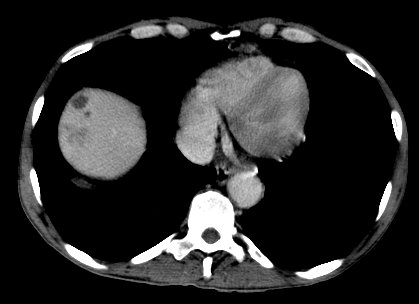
CT of the upper abdomen, portal venous phase, series of 6 axial images, cranial to caudal, liver window, W 200 L 80.
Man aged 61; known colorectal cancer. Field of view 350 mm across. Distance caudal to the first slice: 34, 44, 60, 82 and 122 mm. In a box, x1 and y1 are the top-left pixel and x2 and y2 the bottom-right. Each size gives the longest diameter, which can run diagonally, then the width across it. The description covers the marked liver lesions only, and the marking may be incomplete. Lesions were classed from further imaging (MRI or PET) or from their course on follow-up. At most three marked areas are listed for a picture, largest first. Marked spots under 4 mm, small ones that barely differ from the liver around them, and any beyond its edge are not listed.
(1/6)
Three focal liver lesions are marked on this slice. (1) 2.1 x 1.3 cm mildly hypoattenuating lesion in the right lobe, within x1=64 y1=126 x2=86 y2=144. (2) 1.5 x 1.4 cm rounded hypoattenuating lesion in the right liver lobe, subcapsular, about 35 HU, within x1=71 y1=94 x2=88 y2=110. (3) 0.5 cm hypoattenuating lesion in the right lobe, within x1=85 y1=112 x2=89 y2=116. Lesion 3 is under 1 cm, too small to characterize on CT. Lesion 1 has about 20 HU lower attenuation than the background liver (80 versus 100 HU). All of them proved to be malignant.
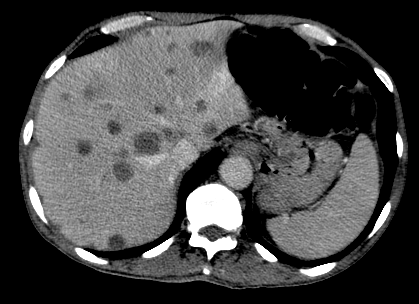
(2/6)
Numerous liver lesions are marked on this slice. (1) Round hypoattenuating lesion, 2.5 x 2.3 cm, in the liver, within x1=132 y1=132 x2=160 y2=156. (2) 2.8 x 1.8 cm heterogeneous lesion in the right lobe, mostly 40 to 70 HU, within x1=113 y1=149 x2=133 y2=181. (3) 2.2 x 1.4 cm oval hypoattenuating focal lesion in the left hepatic lobe, about 50 HU, within x1=190 y1=40 x2=215 y2=57. Lesion 1 has about 45 HU lower attenuation than the background liver (45 versus 90 HU). Those listed proved malignant.
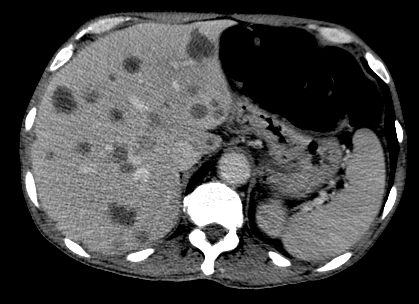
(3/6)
This slice shows many marked lesions scattered through the liver. (1) Hypoattenuating focal lesion, 2.7 x 2.6 cm, in the left lobe, within x1=186 y1=30 x2=216 y2=61. (2) Hypoattenuating lesion, 2.5 x 2.1 cm, about 35 HU, in the right lobe, within x1=52 y1=87 x2=77 y2=114. (3) 2.6 x 1.9 cm hypoattenuating lesion in the right lobe, about 35 HU, within x1=108 y1=203 x2=135 y2=226. Lesion 1 has about 55 HU lower attenuation than the background liver (35 versus 90 HU). All of them proved to be malignant.
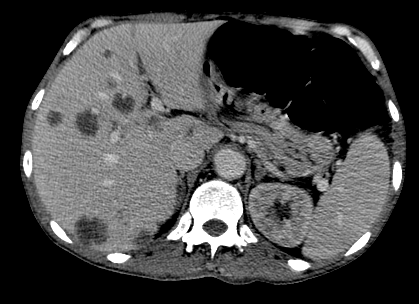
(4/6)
This slice shows nine marked liver lesions. (1) Hypoattenuating focal lesion, 2.9 x 2.7 cm, in the right hepatic lobe, within x1=75 y1=216 x2=107 y2=245. (2) 2.2 x 2.0 cm rounded hypoattenuating lesion in the right lobe, about 35 HU, within x1=76 y1=111 x2=99 y2=136. (3) Hypoattenuating lesion, 1.9 x 1.6 cm, about 30 HU, in the right lobe, within x1=113 y1=94 x2=134 y2=114. Lesion 1's attenuation is about 30 HU; the background liver is about 85 HU. All of them proved to be malignant.
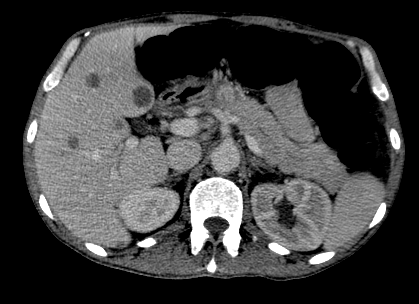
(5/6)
At least three marked liver lesions are seen on this slice. (1) Rounded hypoattenuating lesion, 1.9 x 1.7 cm, in the liver, within x1=133 y1=87 x2=151 y2=108. (2) 1.4 x 1.3 cm hypoattenuating focal lesion in the right lobe, about 45 HU, within x1=85 y1=73 x2=101 y2=88. (3) 1.1 x 1.0 cm round hypoattenuating focal lesion in the right lobe, about 55 HU, within x1=68 y1=136 x2=79 y2=148. Lesion 1 measures about 35 HU relative to about 80 HU in the background liver. All of them proved to be malignant.
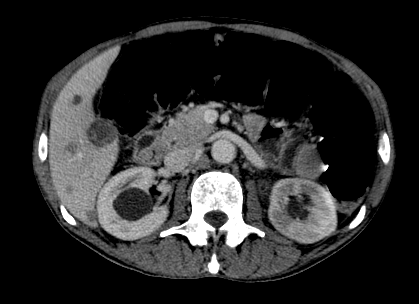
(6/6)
Four marked liver lesions are seen on this slice. (1) Round hypoattenuating focal lesion, 2.6 x 2.2 cm, in the right hepatic lobe, within x1=87 y1=121 x2=116 y2=147. (2) 0.9 cm hypoattenuating lesion in the right hepatic lobe, within x1=73 y1=95 x2=82 y2=105. (3) 0.8 cm hypoattenuating focal lesion in the right liver lobe, within x1=67 y1=144 x2=76 y2=153. Lesion 1 measures about 35 HU relative to about 85 HU in the background liver. All of them were classed as malignant.
Summary: More than 15 liver lesions are marked in the scan in both lobes. Over all slices, the largest is 4.3 x 4.3 x 3.2 cm in extent (transverse x anteroposterior x craniocaudal), about 14 mL.
Outcome: Some proved malignant and some benign.